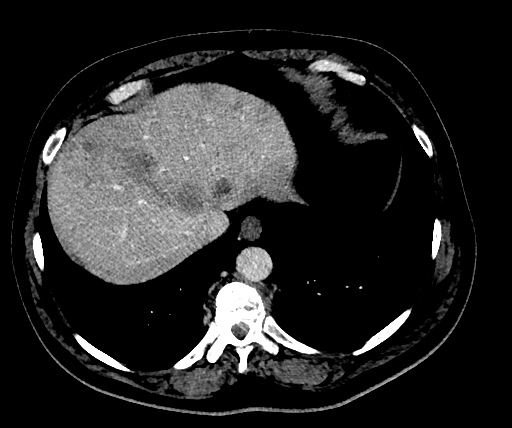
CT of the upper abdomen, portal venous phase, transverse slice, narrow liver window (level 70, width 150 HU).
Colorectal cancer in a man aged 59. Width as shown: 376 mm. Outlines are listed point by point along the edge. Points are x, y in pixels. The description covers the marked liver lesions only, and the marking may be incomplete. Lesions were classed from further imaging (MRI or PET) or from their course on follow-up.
Findings: Four focal liver lesions are marked on this slice. (1) 1.9 x 1.9 cm round hypoattenuating focal lesion in the liver, outline (190, 187) (195, 188) (203, 200) (200, 208) (197, 211) (191, 213) (183, 211) (177, 203) (179, 194) (184, 189). (2) Oval hypoattenuating lesion, 2.0 x 1.6 cm, about 60 HU, in the liver, outline (142, 153) (150, 155) (155, 164) (152, 172) (146, 178) (137, 179) (133, 174) (133, 163). (3) Oval hypoattenuating lesion, 1.5 x 1.1 cm, about 50 HU, in the left liver lobe, outline (220, 177) (224, 177) (227, 179) (229, 189) (222, 195) (216, 195) (214, 192) (214, 185) (216, 180). (4) 1.1 x 0.8 cm ovoid mildly hypoattenuating lesion in the right liver lobe, about 55 HU, outline (85, 141) (88, 141) (97, 146) (94, 150) (87, 151) (83, 147) (83, 143). Lesion 1 has about 20 HU lower attenuation than the background liver (60 versus 80 HU).
IMPRESSION: Multiple liver lesions in both lobes, up to 2.0 cm here. All are hypoattenuating to the liver.
Final class: All of them were malignant.